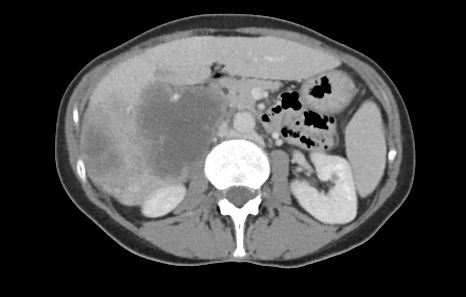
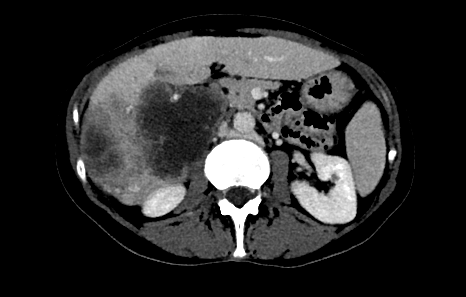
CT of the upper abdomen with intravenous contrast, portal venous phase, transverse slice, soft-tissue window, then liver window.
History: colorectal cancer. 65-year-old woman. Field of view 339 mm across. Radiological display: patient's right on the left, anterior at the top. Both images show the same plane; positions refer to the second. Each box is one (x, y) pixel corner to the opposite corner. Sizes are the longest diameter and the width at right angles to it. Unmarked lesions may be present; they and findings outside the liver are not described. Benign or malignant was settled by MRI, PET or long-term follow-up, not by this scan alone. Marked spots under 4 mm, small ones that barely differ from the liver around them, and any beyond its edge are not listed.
This slice shows two marked areas that are joined on neighboring slices. (1) 8.1 x 6.3 cm heterogeneous mass lesion mostly in the right hepatic lobe, within (137, 83) to (227, 179). (2) 4.1 x 2.9 cm hypoattenuating mass in the right lobe, about 50 HU, within (79, 124) to (121, 178). Most of part 1 measures between 25 and 55 HU, relative to about 100 HU in the adjacent liver. The lesion was classed as malignant.